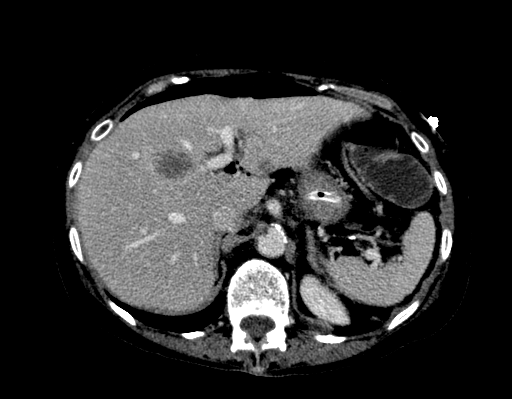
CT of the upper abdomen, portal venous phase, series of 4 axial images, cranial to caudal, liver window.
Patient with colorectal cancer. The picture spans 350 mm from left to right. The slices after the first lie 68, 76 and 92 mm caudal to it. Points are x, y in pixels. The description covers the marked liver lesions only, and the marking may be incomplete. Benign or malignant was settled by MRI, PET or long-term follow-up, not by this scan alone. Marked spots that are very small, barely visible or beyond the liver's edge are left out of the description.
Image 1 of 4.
Two focal liver lesions are marked on this slice. (1) 24 by 18 mm hypoattenuating lesion in the liver, at (173, 166). (2) 6 mm hypoattenuating lesion in the left liver lobe, with the slice passing through its inferior margin, at (265, 165). Lesion 1 measures about 55 HU relative to about 95 HU in the background liver. Both proved malignant.
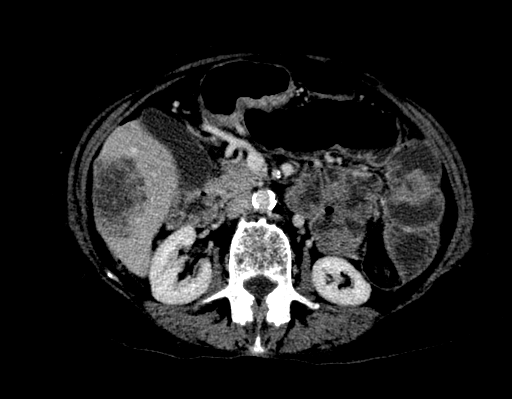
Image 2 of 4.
Ovoid heterogeneous lesion in the right lobe, extending to the liver capsule, about 56 by 41 mm. Its attenuation varies from about 25 to 65 HU, relative to about 95 HU in the background liver. It was classed as malignant.
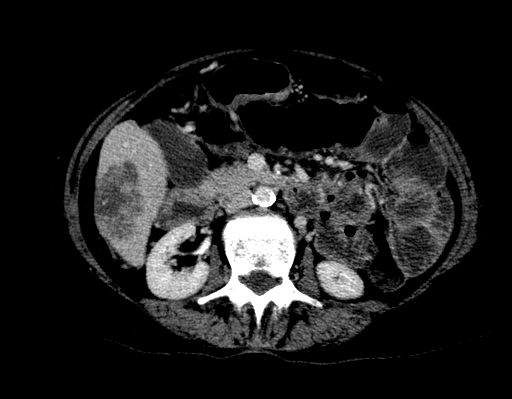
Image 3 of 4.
There is a heterogeneous lesion in the right liver lobe, extending to the liver capsule, measuring about 52 by 33 mm. Its attenuation varies from about 35 to 65 HU, relative to about 100 HU in the background liver. It proved to be malignant.
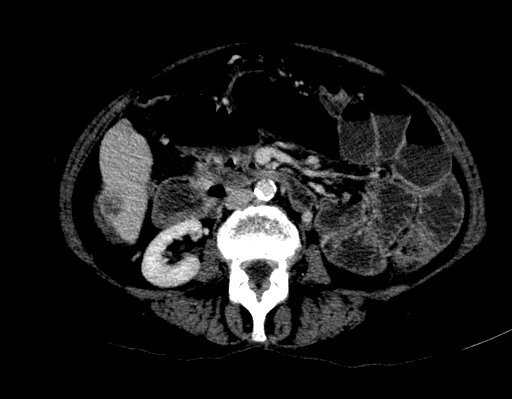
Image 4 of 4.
A rounded hypoattenuating focal lesion is seen in the right liver lobe; it measures about 16 by 14 mm on this slice. This slice passes through the inferior margin of the lesion. It has about 45 HU lower attenuation than the background liver (50 versus 95 HU). It was classed as malignant.
Impression: These slices show three marked liver lesions in both lobes. Over all its slices, the largest spans 38 mm transverse, 59 mm anteroposterior and 54 mm craniocaudal, volume about 49 mL.
Outcome: All of them proved malignant.